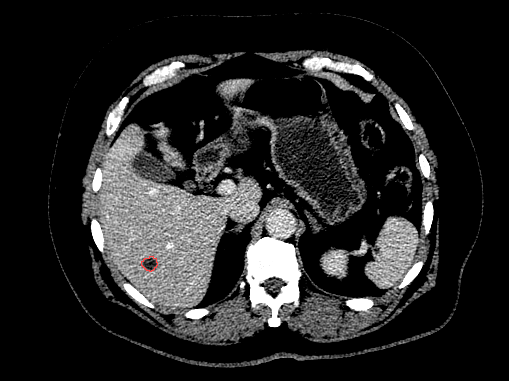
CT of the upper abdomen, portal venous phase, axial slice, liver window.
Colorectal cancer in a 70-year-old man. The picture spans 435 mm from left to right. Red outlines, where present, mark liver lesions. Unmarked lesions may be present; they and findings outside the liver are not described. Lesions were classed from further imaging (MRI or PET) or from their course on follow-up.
This slice shows a round markedly hypoattenuating lesion of about 12 by 11 mm in the right hepatic lobe, posteriorly. It measures about 10 HU relative to about 75 HU in the background liver. It is well defined. It was classed as benign.